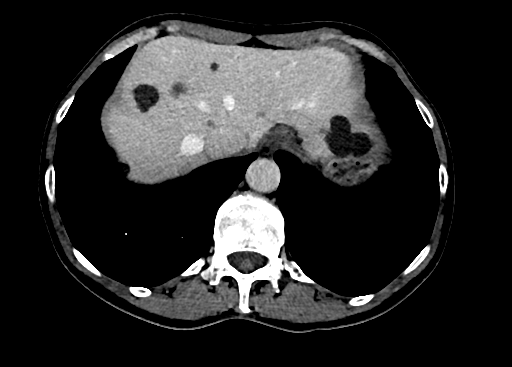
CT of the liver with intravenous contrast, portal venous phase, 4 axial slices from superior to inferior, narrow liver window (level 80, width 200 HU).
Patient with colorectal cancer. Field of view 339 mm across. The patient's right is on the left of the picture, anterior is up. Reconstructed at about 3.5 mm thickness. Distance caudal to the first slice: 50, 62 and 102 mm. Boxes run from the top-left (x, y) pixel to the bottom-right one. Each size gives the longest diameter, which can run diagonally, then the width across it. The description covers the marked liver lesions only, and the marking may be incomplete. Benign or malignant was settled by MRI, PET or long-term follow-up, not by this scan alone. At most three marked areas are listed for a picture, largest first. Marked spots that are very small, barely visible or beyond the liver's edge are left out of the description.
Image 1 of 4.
Five focal liver lesions are marked on this slice. (1) 33 by 25 mm markedly hypoattenuating lesion mostly in the left hepatic lobe, within (324, 114) to (370, 158). (2) 18 by 17 mm round markedly hypoattenuating lesion in the liver, within (133, 84) to (159, 111). (3) 11 by 9 mm round hypoattenuating lesion in the liver, with the slice passing through its inferior margin, within (172, 83) to (186, 96). Lesion 1 has about 105 HU lower attenuation than the adjacent liver (-5 versus 100 HU).
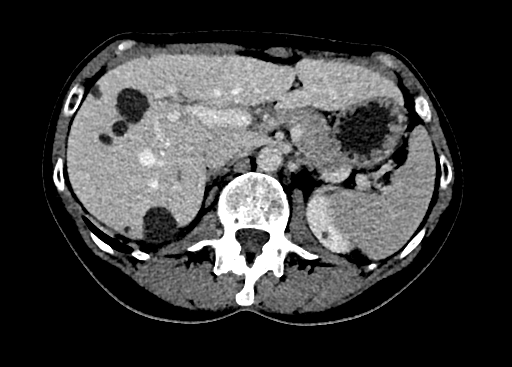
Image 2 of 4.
This slice shows seven marked areas in the liver. Areas 1 and 3 are parts of one outlined lesion. (1) Markedly hypoattenuating lesion, 35 by 24 mm, in the right hepatic lobe, within (112, 85) to (149, 136). (2) 23 by 21 mm round markedly hypoattenuating lesion in the right hepatic lobe, posteriorly, subcapsular, within (144, 207) to (176, 240). (3) 10 by 7 mm oval markedly hypoattenuating focal lesion in the right lobe, within (99, 134) to (112, 145). Area 1 measures about 10 HU relative to about 110 HU in the background liver. It is well circumscribed.
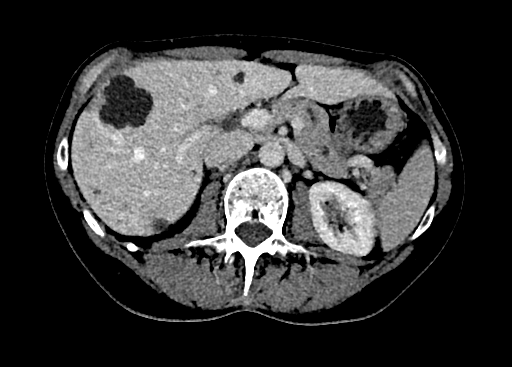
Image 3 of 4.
This slice shows three marked liver lesions. (1) 36 by 36 mm markedly hypoattenuating focal lesion in the right hepatic lobe, within (102, 74) to (153, 125). (2) 12 by 8 mm oval hypoattenuating lesion in the right hepatic lobe, posteriorly, subcapsular, with the slice passing through its inferior margin, within (153, 218) to (168, 232). (3) Hypoattenuating lesion, 9 by 7 mm, in the left hepatic lobe, within (235, 71) to (244, 83). Lesion 1's attenuation is about 10 HU; the background liver is about 110 HU. It is well circumscribed.
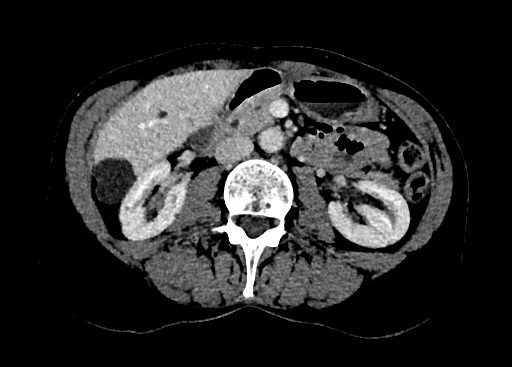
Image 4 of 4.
Two focal liver lesions are marked on this slice. (1) 32 by 29 mm markedly hypoattenuating lesion in the right hepatic lobe, inferiorly, subcapsular, within (95, 158) to (136, 203). (2) Hypoattenuating lesion, 8 by 6 mm, in the liver, within (157, 111) to (167, 118). Lesion 2 is too small to characterize on this CT alone. Lesion 1's attenuation is about 10 HU; the background liver is about 110 HU. Its margin is well defined.
Conclusion: More than 15 liver lesions are marked in the scan in both lobes. The largest has a longest axial diameter of 45 mm over all slices and a craniocaudal extent of 36 mm; its volume is about 19 mL.
Outcome: On further imaging or long-term follow-up, all of them proved benign.